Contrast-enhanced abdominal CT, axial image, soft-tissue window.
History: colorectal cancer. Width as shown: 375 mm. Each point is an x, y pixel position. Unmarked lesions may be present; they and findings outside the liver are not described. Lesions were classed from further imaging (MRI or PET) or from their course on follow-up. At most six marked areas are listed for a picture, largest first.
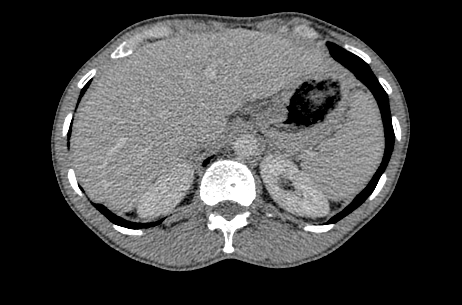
FINDINGS: No focal liver lesion is marked on this slice.